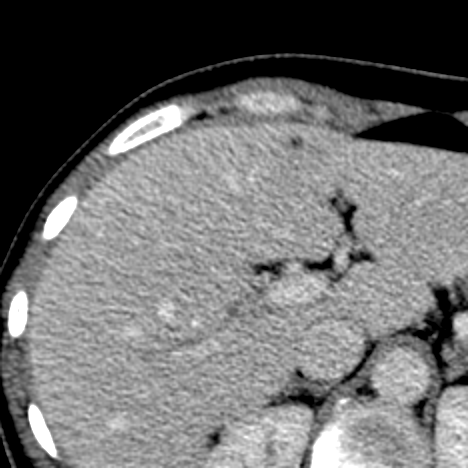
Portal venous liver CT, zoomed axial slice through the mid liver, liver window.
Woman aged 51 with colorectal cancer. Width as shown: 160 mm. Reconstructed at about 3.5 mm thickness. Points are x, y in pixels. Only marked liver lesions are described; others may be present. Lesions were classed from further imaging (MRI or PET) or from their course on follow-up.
FINDINGS: There is a hypoattenuating lesion in the left liver lobe, measuring about 7 by 5 mm. It is too small to characterize. It lies at (297, 143).
Impression: Hypoattenuating lesion in the left liver lobe, up to 7 mm here.
Outcome: It was classed as benign on MRI, PET or follow-up.